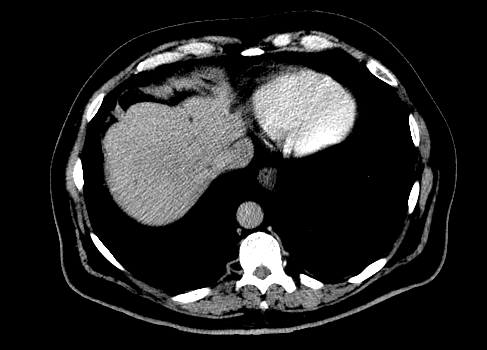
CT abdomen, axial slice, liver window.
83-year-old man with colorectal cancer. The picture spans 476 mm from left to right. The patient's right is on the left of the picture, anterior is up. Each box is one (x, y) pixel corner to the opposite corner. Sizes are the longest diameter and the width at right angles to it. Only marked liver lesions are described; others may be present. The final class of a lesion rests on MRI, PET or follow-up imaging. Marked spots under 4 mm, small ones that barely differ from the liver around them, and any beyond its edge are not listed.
Liver: This slice shows at least three marked liver lesions. (1) 8 mm hypoattenuating lesion in the liver, within (206, 164) to (212, 171). (2) Hypoattenuating lesion, 8 by 6 mm, in the left liver lobe, within (229, 105) to (234, 112). (3) Hypoattenuating focal lesion, 6 mm, in the liver, within (188, 116) to (193, 122). Lesion 3 is under 1 cm, too small to characterize on CT. Lesion 1 is under 1 cm, too small to characterize on CT.
IMPRESSION: Multiple liver lesions, up to 8 mm here. All are hypoattenuating to the liver.
Result of further work-up: All of them proved benign.